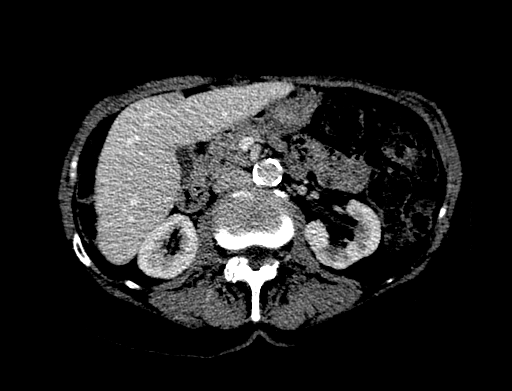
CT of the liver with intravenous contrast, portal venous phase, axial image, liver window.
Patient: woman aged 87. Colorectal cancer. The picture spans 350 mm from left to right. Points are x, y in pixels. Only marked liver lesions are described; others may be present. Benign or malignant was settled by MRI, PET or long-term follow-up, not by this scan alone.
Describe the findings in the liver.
Mildly hypoattenuating focal lesion in the liver, about 0.9 x 0.7 cm.
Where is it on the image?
Position: (173, 99).
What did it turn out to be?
On further imaging or long-term follow-up, it proved benign.